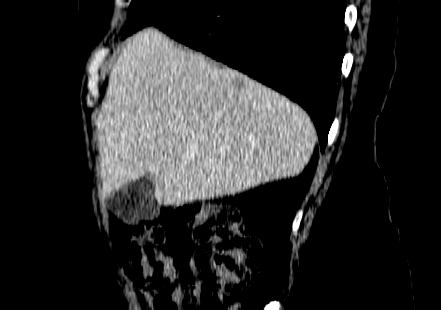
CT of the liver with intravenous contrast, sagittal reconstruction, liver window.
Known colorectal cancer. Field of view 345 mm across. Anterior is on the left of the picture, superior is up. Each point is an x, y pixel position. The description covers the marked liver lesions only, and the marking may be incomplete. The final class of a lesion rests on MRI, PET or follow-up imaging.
FINDINGS: There is a hypoattenuating lesion in the right lobe, measuring about 13 x 10 mm. Its attenuation is about 65 HU; the background liver is about 85 HU. It lies at (236, 84).
IMPRESSION: Hypoattenuating lesion of 13 mm in the right lobe.
Outcome: Malignant.